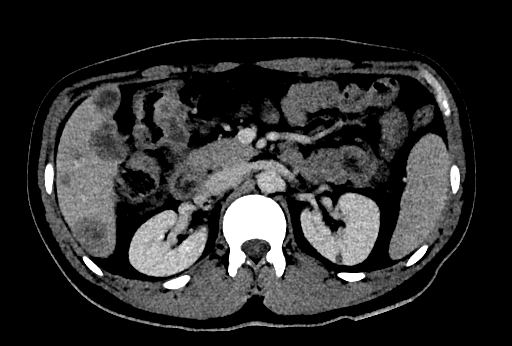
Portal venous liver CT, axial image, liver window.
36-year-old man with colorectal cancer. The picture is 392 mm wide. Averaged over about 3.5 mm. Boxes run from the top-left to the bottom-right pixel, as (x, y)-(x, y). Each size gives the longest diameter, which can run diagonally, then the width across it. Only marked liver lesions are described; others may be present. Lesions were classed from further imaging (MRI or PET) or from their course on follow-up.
Five marked areas are seen in the liver on this slice. Some of them are parts of one outlined lesion. (1) 3.2 x 2.4 cm ovoid hypoattenuating lesion in the right lobe, within (90, 122)-(122, 160). (2) 2.9 x 2.3 cm hypoattenuating lesion in the right liver lobe, posteriorly, about 55 HU, within (74, 218)-(108, 248). (3) 2.1 x 1.9 cm round heterogeneous lesion in the right hepatic lobe, anteriorly, subcapsular, mostly 20 to 40 HU, within (94, 88)-(119, 113). (4) 1.4 x 0.9 cm ovoid hypoattenuating focal lesion in the right liver lobe, about 55 HU, within (69, 146)-(83, 161). (5) 0.9 x 0.7 cm hypoattenuating lesion in the right lobe, within (61, 175)-(70, 185). Area 1's attenuation is about 40 HU; the background liver is about 85 HU. All of them proved to be malignant.